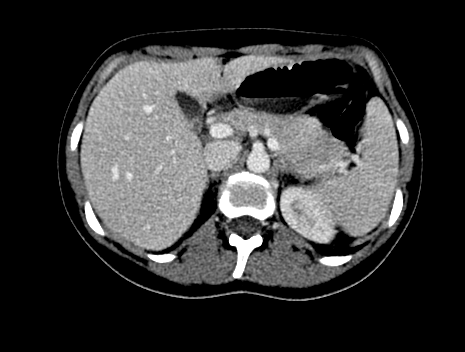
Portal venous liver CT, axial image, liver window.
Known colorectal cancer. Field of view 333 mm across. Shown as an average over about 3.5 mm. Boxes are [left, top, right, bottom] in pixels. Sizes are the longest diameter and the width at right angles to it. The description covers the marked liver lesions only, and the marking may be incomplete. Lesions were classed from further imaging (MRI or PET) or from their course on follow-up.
There is a hypoattenuating lesion in the left liver lobe, subcapsular, measuring about 0.7 cm. It lies within [215, 57, 221, 65]. On further imaging or long-term follow-up, it proved benign.